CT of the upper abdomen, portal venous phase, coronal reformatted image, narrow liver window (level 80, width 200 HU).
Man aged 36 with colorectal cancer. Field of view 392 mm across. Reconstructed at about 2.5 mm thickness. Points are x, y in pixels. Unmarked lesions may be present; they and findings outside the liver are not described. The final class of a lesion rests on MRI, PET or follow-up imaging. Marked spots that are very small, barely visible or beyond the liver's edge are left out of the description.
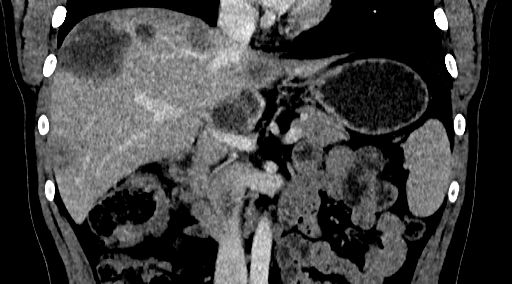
At least six marked areas are seen in the liver on this plane. Areas 1 and 3 join outside this plane. (1) 58 by 53 mm hypoattenuating mass lesion in the right hepatic lobe, extending to the liver capsule, at (94, 48). (2) Hypoattenuating lesion, 38 by 30 mm, about 30 HU, in the liver, at (235, 113). (3) Mildly hypoattenuating lesion, 27 by 23 mm, about 60 HU, in the right liver lobe, at (62, 155). (4) 26 by 21 mm hypoattenuating lesion in the liver, subcapsular, about 55 HU, at (200, 37). (5) Rounded hypoattenuating lesion, 16 by 14 mm, about 30 HU, in the right liver lobe, at (146, 32). (6) 14 by 6 mm hypoattenuating focal lesion in the liver, with the plane passing through its posterior margin, at (262, 68). Area 1 has about 55 HU lower attenuation than the background liver (30 versus 85 HU). On further imaging or long-term follow-up, all of them proved malignant.